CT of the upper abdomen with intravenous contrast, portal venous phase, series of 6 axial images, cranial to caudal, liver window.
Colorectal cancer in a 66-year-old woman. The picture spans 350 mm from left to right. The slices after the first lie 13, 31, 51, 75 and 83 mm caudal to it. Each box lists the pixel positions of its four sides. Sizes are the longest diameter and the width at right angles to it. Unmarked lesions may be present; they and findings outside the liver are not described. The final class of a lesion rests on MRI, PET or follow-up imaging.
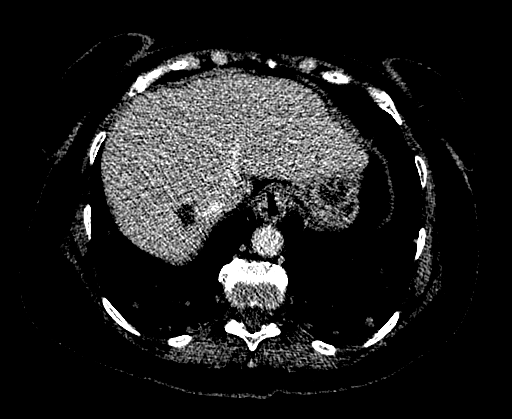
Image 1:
Two marked liver lesions are seen on this slice. (1) Hypoattenuating lesion, 16 x 12 mm, in the right liver lobe, within left=178, top=204, right=195, bottom=226. (2) Hypoattenuating lesion, 6 mm, in the left liver lobe, within left=314, top=154, right=320, bottom=162. Lesion 2 is under 1 cm, too small to characterize on CT. Lesion 1 has about 80 HU lower attenuation than the background liver (15 versus 95 HU). It is well circumscribed.
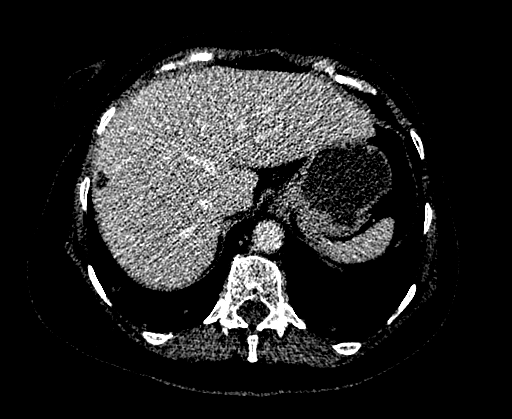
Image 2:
A hypoattenuating lesion is seen in the right liver lobe; it measures about 14 x 11 mm on this slice. It has about 80 HU lower attenuation than the background liver (25 versus 105 HU). It is well defined. Position: left=94, top=170, right=109, bottom=189.
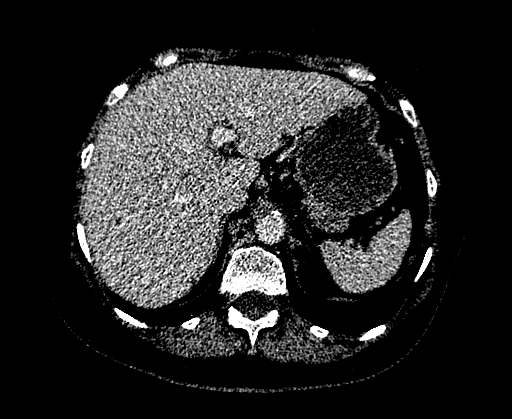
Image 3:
Two focal liver lesions are marked on this slice. (1) Hypoattenuating lesion, 9 mm, in the left lobe, within left=280, top=131, right=291, bottom=142. (2) Hypoattenuating focal lesion, 7 mm, in the right hepatic lobe, within left=114, top=217, right=122, bottom=226. They are under 1 cm, too small to characterize on CT.
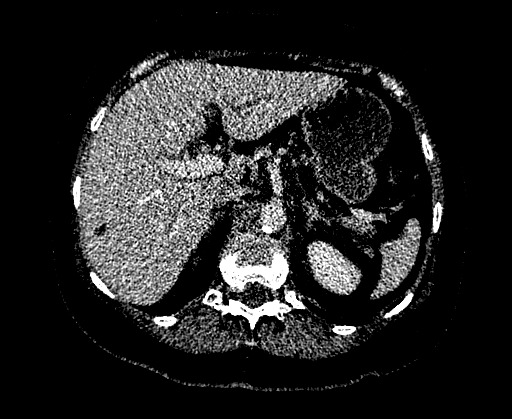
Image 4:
There is a hypoattenuating lesion in the right lobe, measuring about 11 x 10 mm. It has about 75 HU lower attenuation than the background liver (20 versus 95 HU). It is well defined. It lies within left=93, top=222, right=107, bottom=237.
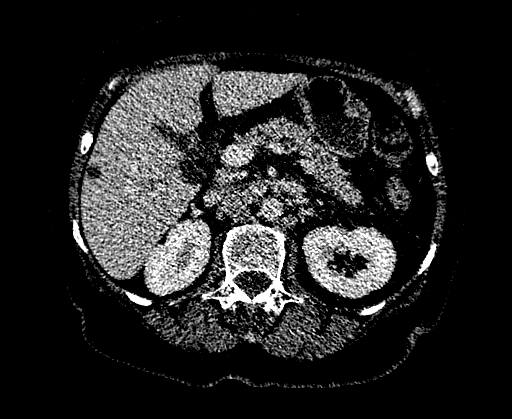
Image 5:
Two marked liver lesions are seen on this slice. (1) Markedly hypoattenuating lesion, 16 x 13 mm, in the liver, subcapsular, within left=183, top=164, right=205, bottom=183. (2) 10 x 9 mm markedly hypoattenuating lesion in the right liver lobe, in its inferior part, about 15 HU, within left=87, top=165, right=101, bottom=177. Lesion 1 has about 80 HU lower attenuation than the background liver (10 versus 90 HU).
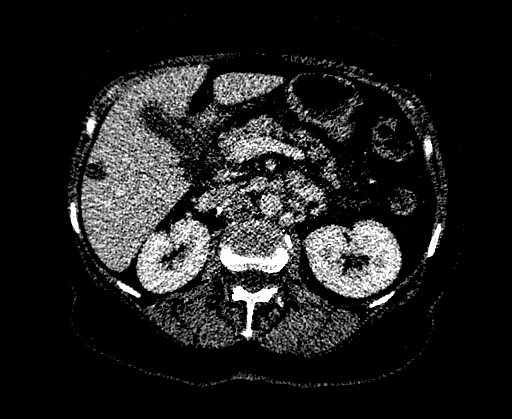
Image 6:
Two focal liver lesions are marked on this slice. (1) Rounded hypoattenuating focal lesion, 17 x 15 mm, in the right liver lobe, inferiorly, subcapsular, within left=85, top=159, right=110, bottom=180. (2) Hypoattenuating lesion, 8 x 5 mm, in the liver, with the slice passing through its inferior margin, within left=183, top=171, right=191, bottom=181. Lesion 1 measures about 15 HU relative to about 100 HU in the background liver. It is well circumscribed.
Conclusion: Disseminated liver lesions, more than 15 in both lobes. The largest by volume has a longest axial diameter of 16 mm over all slices and a craniocaudal extent of 16 mm; its volume is about 1.8 mL.
Outcome: All of them were classed as benign on MRI, PET or follow-up.